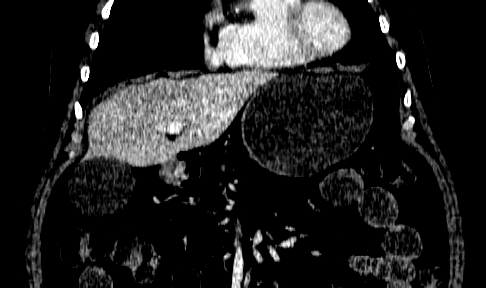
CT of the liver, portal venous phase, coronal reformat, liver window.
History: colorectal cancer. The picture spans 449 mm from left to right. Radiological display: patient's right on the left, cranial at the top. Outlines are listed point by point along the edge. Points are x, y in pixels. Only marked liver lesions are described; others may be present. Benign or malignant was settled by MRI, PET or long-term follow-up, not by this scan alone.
{"findings": "No focal lesion was marked in the liver shown. Liver attenuation is about 85 HU."}